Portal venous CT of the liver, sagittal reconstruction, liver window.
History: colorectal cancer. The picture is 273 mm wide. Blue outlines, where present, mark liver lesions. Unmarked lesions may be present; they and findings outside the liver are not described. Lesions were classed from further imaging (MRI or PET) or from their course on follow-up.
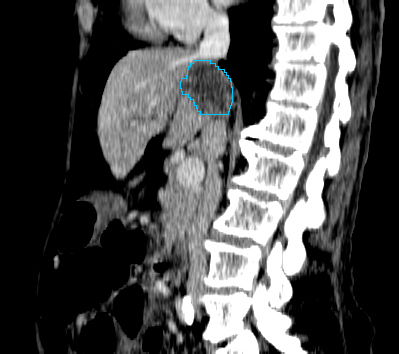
{"findings": "Hypoattenuating lesion in the liver, subcapsular, about 43 by 32 mm.", "appearance": "It has about 55 HU lower attenuation than the background liver (35 versus 90 HU).", "impression": "Hypoattenuating lesion in the liver, up to 43 mm here.", "outcome": "Malignant."}